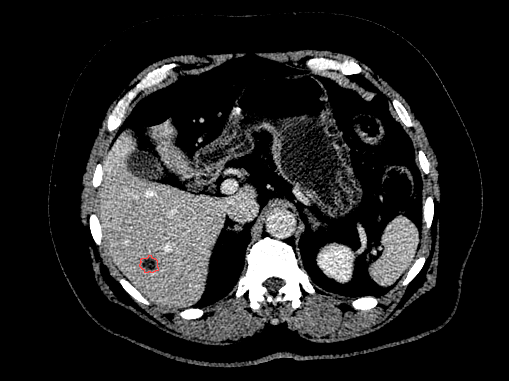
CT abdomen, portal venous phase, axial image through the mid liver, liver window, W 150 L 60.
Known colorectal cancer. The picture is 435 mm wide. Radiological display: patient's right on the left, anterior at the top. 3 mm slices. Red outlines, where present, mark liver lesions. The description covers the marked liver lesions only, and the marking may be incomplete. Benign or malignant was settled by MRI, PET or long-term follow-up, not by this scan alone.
FINDINGS: A markedly hypoattenuating lesion is seen in the right hepatic lobe, posteriorly; it measures about 15 by 12 mm on this slice. Its attenuation is about 5 HU; the background liver is about 70 HU. It is well defined.
Conclusion: Markedly hypoattenuating lesion in the right hepatic lobe, up to 15 mm here.
Outcome: Benign lesion.